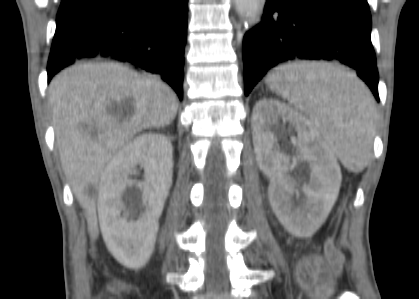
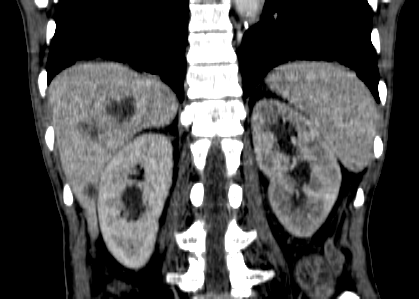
Liver CT, portal venous phase, coronal reconstruction, soft-tissue window, then liver window.
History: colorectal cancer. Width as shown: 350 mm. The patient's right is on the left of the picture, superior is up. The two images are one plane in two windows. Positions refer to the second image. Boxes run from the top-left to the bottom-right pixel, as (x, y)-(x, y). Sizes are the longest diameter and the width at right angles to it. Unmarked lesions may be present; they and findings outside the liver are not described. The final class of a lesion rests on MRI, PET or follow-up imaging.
Findings: Three marked liver lesions are seen on this plane. (1) Rounded hypoattenuating focal lesion, 26 by 22 mm, in the right lobe, within (107, 96)-(136, 121). (2) Hypoattenuating focal lesion, 17 by 10 mm, in the right lobe, with the plane passing through its anterior margin, within (82, 122)-(98, 138). (3) Hypoattenuating lesion, 13 by 11 mm, in the right liver lobe, within (85, 184)-(96, 198). Lesion 1 has about 60 HU lower attenuation than the background liver (25 versus 85 HU).
Conclusion: Three liver lesions in the right lobe, the largest 26 mm on this plane. All are hypoattenuating to the liver.
Outcome: On further imaging or long-term follow-up, all of them proved malignant.